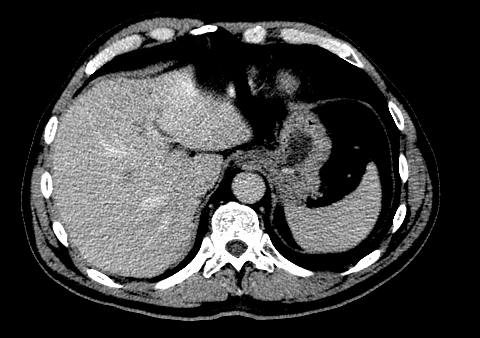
CT of the upper abdomen, portal venous phase, axial slice, liver window, W 180 L 60.
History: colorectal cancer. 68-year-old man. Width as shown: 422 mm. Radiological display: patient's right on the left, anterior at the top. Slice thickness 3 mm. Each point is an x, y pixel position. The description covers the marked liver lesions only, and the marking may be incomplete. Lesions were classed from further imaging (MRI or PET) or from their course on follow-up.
FINDINGS: This slice shows a mildly hypoattenuating lesion of about 7 x 4 mm in the liver. It is too small to characterize on this CT alone. It lies at (149, 90).
Conclusion: Mildly hypoattenuating lesion in the liver, up to 7 mm here.
Outcome: It was classed as benign on MRI, PET or follow-up.